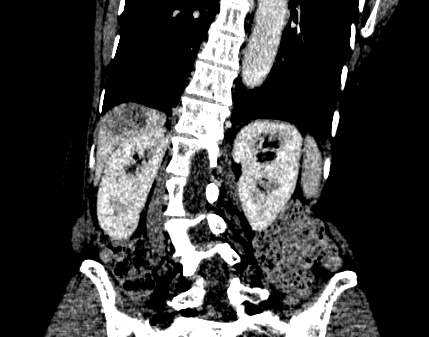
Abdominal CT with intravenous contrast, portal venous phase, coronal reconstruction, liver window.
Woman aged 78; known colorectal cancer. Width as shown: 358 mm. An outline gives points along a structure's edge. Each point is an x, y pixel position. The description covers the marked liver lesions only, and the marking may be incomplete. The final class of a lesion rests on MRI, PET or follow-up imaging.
- Findings: This plane shows a hypoattenuating lesion of about 37 by 28 mm in the right hepatic lobe, subcapsular.
- Appearance: Its attenuation is about 60 HU; the background liver is about 105 HU.
- Position: 125,102 137,102 138,104 141,104 145,108 147,115 147,123 145,126 142,126 137,132 131,132 130,130 128,132 121,133 111,132 105,125 105,120 108,118 110,113 114,111 114,109 117,109 121,104 124,104.
- Impression: Hypoattenuating lesion in the right hepatic lobe, up to 37 mm here.
- Outcome: Malignant.